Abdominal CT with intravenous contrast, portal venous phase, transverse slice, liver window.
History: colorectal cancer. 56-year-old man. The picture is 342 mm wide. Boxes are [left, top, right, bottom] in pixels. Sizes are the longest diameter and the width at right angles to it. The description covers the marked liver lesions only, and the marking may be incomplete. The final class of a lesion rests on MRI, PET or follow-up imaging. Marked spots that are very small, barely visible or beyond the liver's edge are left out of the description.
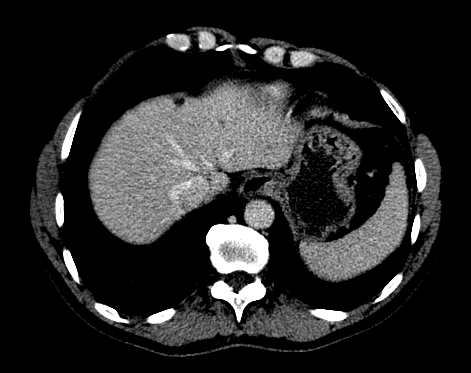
Liver: At least two marked liver lesions are seen on this slice. (1) Hypoattenuating lesion, 9 mm, in the liver, within [174, 98, 185, 107]. (2) Hypoattenuating focal lesion, 6 mm, in the liver, within [181, 203, 188, 210]. They are under 1 cm, too small to characterize on CT.
Conclusion: Multiple liver lesions, up to 9 mm here.
Outcome: Both were classed as benign on MRI, PET or follow-up.